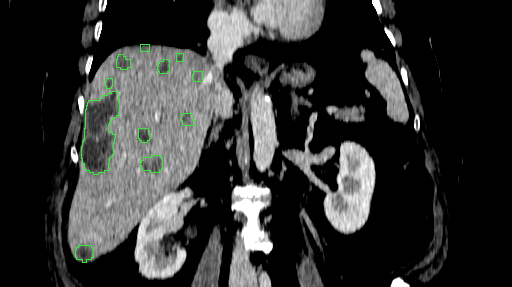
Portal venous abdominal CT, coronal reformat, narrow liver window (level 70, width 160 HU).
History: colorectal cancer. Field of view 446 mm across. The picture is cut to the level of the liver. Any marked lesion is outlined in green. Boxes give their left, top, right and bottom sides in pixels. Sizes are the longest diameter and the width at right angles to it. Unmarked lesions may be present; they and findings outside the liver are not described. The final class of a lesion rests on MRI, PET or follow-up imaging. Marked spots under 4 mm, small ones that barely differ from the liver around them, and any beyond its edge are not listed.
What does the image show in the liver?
This plane shows at least nine marked liver lesions.
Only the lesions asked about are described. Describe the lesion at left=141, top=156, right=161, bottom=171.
Hypoattenuating lesion in the right liver lobe, about 1.9 x 1.4 cm. It measures about 50 HU relative to about 85 HU in the background liver. It was classed as malignant.
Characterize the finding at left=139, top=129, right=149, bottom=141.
Hypoattenuating lesion in the right liver lobe, about 1.2 x 1.0 cm. It has about 40 HU lower attenuation than the background liver (40 versus 80 HU). It proved malignant.
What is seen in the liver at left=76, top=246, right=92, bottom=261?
Round hypoattenuating focal lesion in the right liver lobe, subcapsular, about 1.6 x 1.3 cm. It measures about 35 HU relative to about 80 HU in the background liver. It was classed as malignant.